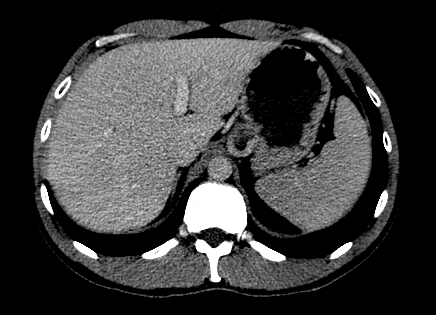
Contrast-enhanced liver CT, axial image, liver window.
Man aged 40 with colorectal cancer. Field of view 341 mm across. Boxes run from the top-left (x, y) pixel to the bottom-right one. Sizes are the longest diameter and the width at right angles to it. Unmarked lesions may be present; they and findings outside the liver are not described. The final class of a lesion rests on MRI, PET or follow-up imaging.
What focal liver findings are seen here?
There is a hypoattenuating lesion in the right lobe, measuring about 0.6 cm.
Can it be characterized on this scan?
It is too small to characterize.
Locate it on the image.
Position: (111, 127) to (117, 134).
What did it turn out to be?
It was classed as benign on MRI, PET or follow-up.